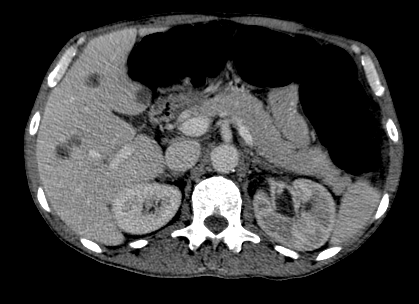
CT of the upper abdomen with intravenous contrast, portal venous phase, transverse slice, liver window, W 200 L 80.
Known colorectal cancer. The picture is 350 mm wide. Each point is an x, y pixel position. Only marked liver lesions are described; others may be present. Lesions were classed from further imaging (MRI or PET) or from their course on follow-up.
FINDINGS: This slice shows three marked liver lesions. (1) Heterogeneous lesion, 25 x 15 mm, in the right hepatic lobe, at (63, 152). (2) Hypoattenuating focal lesion, 13 x 10 mm, about 35 HU, in the liver, at (142, 97). (3) 11 x 10 mm hypoattenuating lesion in the right hepatic lobe, about 40 HU, at (94, 80). Lesion 1 measures mostly 30 to 55 HU, relative to about 95 HU in the background liver.
Conclusion: Multiple liver lesions, up to 25 mm here.
Outcome: MRI, PET or follow-up imaging showed all of them to be malignant.